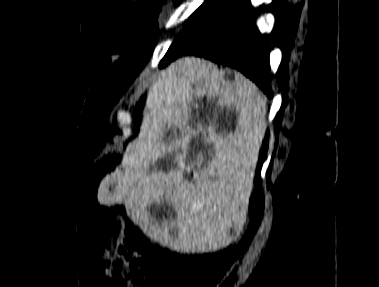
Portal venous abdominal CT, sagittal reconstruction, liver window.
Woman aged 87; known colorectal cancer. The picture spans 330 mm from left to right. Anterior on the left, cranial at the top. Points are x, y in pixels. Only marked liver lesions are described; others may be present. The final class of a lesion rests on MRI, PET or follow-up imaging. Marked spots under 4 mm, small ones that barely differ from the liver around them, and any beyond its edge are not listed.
- Findings: At least six marked areas are seen in the liver on this plane. Areas 1 and 3 join outside this plane. (1) Irregular heterogeneous lesion, 91 by 60 mm, in the right lobe, at (204, 112). (2) Heterogeneous lesion, 38 by 24 mm, mostly 25 to 50 HU, in the right hepatic lobe, at (163, 212). (3) 20 by 15 mm ovoid hypoattenuating lesion in the right liver lobe, about 50 HU, at (171, 133). (4) Rounded hypoattenuating focal lesion, 12 by 10 mm, about 30 HU, in the right hepatic lobe, subcapsular, at (229, 74). (5) 8 mm hypoattenuating lesion in the right hepatic lobe, at (112, 187). (6) Hypoattenuating lesion, 8 mm, in the right lobe, at (232, 230). Areas 5 and 6 are too small to characterize.
- Appearance: Area 1's attenuation varies from about 25 to 55 HU, relative to about 80 HU in the background liver.
- Impression: Multiple liver lesions in the right lobe, up to 91 mm here.
- Outcome: On further imaging or long-term follow-up, all of them proved malignant.